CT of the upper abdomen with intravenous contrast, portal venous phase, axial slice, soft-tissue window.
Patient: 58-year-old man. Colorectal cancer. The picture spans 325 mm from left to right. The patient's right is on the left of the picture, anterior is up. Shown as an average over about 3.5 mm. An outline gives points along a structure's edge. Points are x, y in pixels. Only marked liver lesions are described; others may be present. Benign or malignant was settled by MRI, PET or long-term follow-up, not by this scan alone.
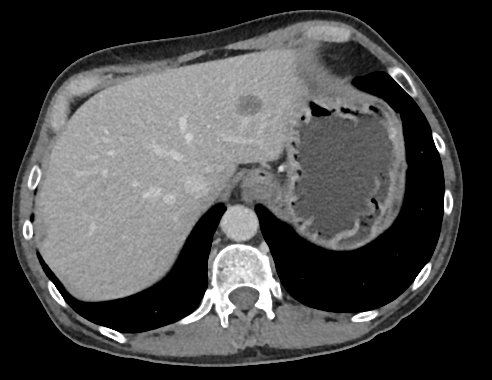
{"findings": "A hypoattenuating lesion is seen in the left hepatic lobe; it measures about 21 x 16 mm on this slice.", "appearance": "It measures about 50 HU relative to about 105 HU in the background liver.", "position": "Its edge follows (243, 94) (244, 96) (247, 94) (258, 96) (264, 102) (264, 105) (261, 107) (263, 111) (249, 117) (247, 115) (244, 117) (236, 114) (233, 111) (236, 109) (234, 104) (240, 102) (235, 99).", "impression": "Hypoattenuating lesion of 21 mm in the left hepatic lobe.", "outcome": "Malignant lesion."}